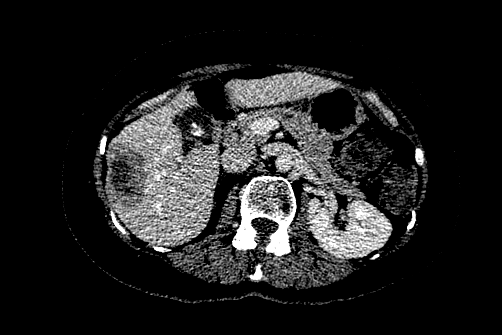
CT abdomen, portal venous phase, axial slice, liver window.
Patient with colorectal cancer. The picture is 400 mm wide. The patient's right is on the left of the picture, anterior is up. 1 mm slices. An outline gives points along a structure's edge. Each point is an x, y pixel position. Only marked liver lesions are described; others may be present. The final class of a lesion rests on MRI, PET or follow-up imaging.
Ovoid heterogeneous mass lesion in the right liver lobe, about 52 by 34 mm. Most of it measures between 30 and 80 HU, relative to about 105 HU in the background liver. Its edge follows 123,142 127,142 134,146 142,157 143,164 143,194 139,202 131,205 122,205 119,203 114,203 110,195 112,175 114,171 114,147 118,143. It proved to be malignant.